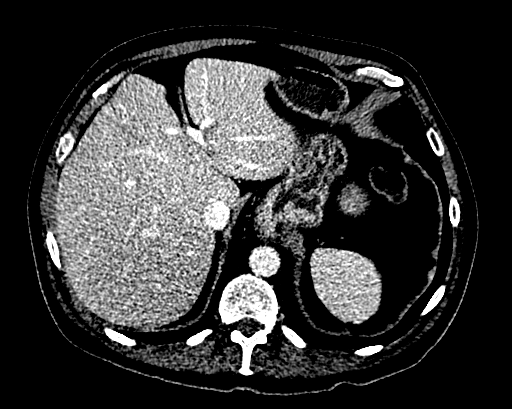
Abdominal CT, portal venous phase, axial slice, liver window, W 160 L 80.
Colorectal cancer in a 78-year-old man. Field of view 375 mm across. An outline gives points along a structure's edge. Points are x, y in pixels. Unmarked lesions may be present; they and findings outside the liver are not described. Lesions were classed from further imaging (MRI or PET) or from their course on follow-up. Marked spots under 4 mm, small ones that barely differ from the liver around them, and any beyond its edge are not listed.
No focal lesion was marked in the liver shown. The liver measures about 105 HU.